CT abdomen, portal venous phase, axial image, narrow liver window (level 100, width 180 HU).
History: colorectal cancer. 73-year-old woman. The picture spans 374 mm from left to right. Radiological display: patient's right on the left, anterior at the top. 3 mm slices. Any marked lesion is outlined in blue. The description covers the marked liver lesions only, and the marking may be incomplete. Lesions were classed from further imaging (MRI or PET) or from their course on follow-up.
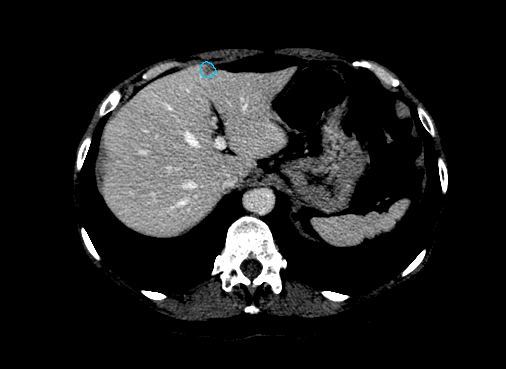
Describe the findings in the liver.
There is a hypoattenuating lesion in the left hepatic lobe, measuring about 0.8 cm.
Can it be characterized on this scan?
It is too small to characterize on this CT alone.
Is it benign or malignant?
On further imaging or long-term follow-up, it proved benign.